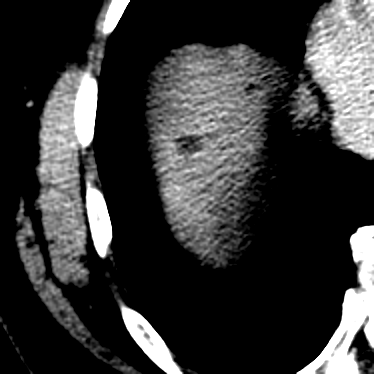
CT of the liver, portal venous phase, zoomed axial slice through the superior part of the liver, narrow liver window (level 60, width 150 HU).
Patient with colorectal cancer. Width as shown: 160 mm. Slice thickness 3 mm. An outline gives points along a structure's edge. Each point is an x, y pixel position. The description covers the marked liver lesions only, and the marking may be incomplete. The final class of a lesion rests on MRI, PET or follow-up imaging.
Description: Hypoattenuating lesion in the right hepatic lobe, near the dome, about 1.4 x 1.0 cm. Its attenuation is about 20 HU; the adjacent liver is about 65 HU. Outline: 180,134 203,134 203,149 191,157 187,153 178,157 176,146 170,140.
Conclusion: Hypoattenuating lesion in the right hepatic lobe, 1.4 cm on this slice.
Outcome: It proved benign.